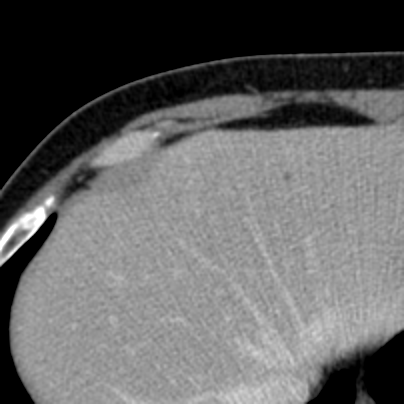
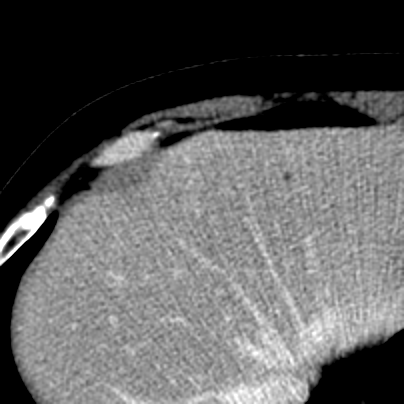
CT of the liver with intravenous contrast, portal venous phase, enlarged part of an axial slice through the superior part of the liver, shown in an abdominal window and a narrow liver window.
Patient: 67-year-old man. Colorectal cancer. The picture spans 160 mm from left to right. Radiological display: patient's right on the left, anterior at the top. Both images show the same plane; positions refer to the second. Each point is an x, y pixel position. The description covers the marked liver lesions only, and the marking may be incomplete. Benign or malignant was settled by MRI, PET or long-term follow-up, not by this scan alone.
FINDINGS: A hypoattenuating focal lesion is seen in the left lobe; it measures about 4 mm on this slice. It is too small to characterize on this CT alone. Position: (288, 176).
Conclusion: Hypoattenuating focal lesion in the left lobe, 4 mm on this slice.
Outcome: On further imaging or long-term follow-up, it proved benign.